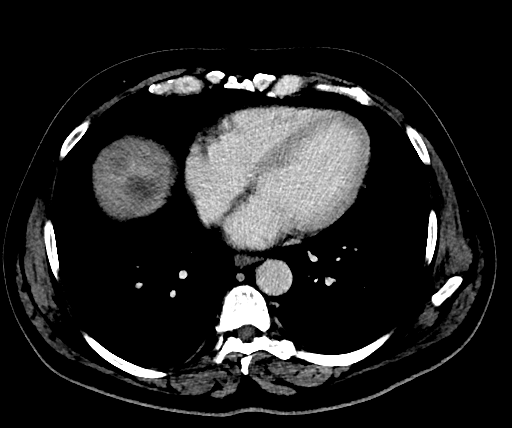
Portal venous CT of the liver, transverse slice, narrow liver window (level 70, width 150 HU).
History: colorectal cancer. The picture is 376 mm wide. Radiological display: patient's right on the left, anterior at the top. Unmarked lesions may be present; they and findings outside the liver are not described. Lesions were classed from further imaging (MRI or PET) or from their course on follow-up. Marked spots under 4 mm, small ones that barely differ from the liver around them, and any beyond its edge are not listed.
Description: An oval hypoattenuating lesion is seen in the liver; it measures about 2.4 x 1.8 cm on this slice. Its attenuation is about 40 HU; the adjacent liver is about 65 HU.
Conclusion: Oval hypoattenuating lesion in the liver, 2.4 cm on this slice.
Outcome: It proved malignant.